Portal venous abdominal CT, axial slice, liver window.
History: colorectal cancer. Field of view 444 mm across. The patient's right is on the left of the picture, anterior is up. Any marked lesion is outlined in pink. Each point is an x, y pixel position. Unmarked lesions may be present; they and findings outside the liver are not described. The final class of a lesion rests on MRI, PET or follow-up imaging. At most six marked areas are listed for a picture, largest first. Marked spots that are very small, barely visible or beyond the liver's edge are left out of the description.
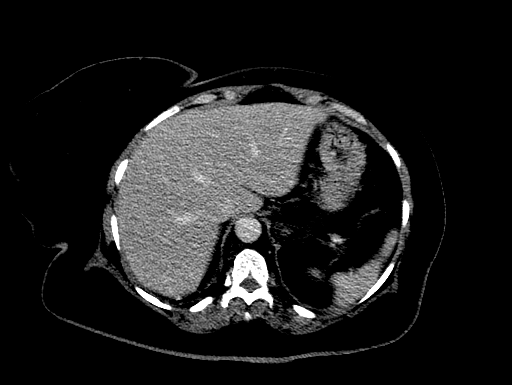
FINDINGS: No liver lesion is outlined on this slice. Liver attenuation is about 80 HU.